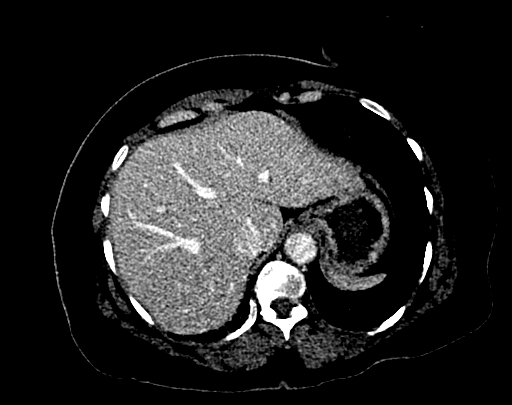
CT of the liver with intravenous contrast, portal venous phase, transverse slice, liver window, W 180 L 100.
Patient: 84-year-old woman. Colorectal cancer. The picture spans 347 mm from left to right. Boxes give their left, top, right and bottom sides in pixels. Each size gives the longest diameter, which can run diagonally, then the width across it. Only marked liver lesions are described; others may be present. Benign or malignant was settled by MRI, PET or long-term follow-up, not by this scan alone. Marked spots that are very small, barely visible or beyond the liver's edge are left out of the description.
- Findings: No liver lesion was outlined on this slice.